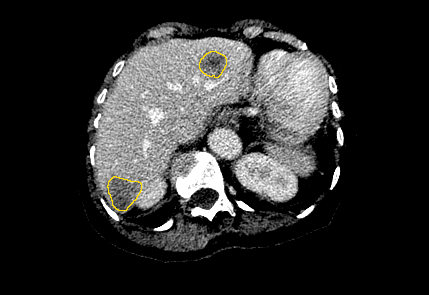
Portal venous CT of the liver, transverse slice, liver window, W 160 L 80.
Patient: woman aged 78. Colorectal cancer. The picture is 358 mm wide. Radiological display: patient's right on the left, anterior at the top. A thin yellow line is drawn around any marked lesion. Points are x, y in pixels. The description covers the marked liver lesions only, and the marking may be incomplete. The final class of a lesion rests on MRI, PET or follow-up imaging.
Liver: This slice shows two marked liver lesions. (1) Hypoattenuating lesion, 2.9 x 2.8 cm, in the right liver lobe, at (123, 192). (2) Rounded hypoattenuating focal lesion, 2.2 x 2.0 cm, in the left lobe, at (213, 63). Lesion 1's attenuation is about 65 HU; the background liver is about 100 HU.
Summary: Two liver lesions, one in each lobe, the larger 2.9 cm on this slice.
Outcome: On further imaging or long-term follow-up, both proved malignant.